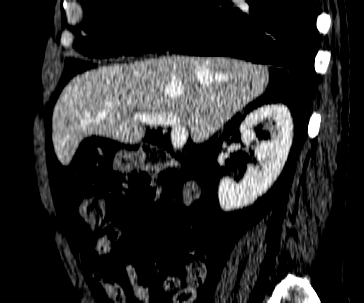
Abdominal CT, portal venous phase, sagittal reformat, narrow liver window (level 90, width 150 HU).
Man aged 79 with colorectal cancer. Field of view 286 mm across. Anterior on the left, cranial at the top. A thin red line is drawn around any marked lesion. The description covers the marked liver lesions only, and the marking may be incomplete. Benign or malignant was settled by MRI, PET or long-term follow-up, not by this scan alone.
- Findings: No focal liver lesion is marked on this plane. The liver measures about 100 HU.